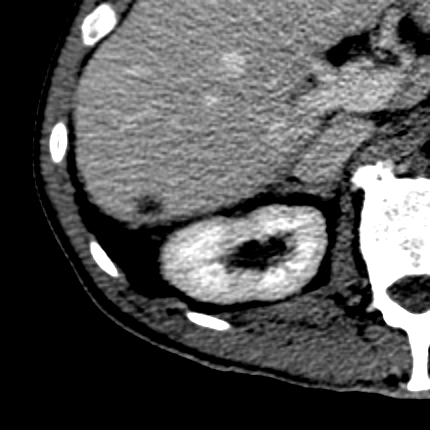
Portal venous abdominal CT, zoomed axial slice, narrow liver window (level 90, width 160 HU).
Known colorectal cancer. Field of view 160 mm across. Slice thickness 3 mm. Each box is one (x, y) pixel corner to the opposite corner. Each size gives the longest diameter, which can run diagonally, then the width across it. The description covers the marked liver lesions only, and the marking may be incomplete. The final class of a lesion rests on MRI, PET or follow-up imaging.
Findings: There is a hypoattenuating lesion in the right hepatic lobe, measuring about 12 by 9 mm. Its attenuation is about 40 HU; the background liver is about 95 HU. It is well defined. Its bounding box is (134, 192) to (165, 215).
Summary: Hypoattenuating lesion in the right hepatic lobe, 12 mm on this slice.
Outcome: MRI, PET or follow-up imaging showed it to be malignant.